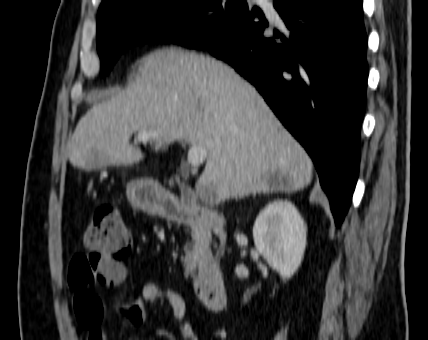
CT of the liver, portal venous phase, sagittal reformat, soft-tissue window.
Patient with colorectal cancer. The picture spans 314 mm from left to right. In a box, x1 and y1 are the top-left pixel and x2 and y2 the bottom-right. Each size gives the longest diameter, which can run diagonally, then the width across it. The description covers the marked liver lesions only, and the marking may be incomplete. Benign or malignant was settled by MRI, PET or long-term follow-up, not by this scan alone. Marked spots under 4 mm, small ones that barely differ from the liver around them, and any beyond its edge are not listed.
Findings: This plane shows at least three marked liver lesions. (1) 26 by 20 mm hypoattenuating lesion in the right lobe, posteriorly, subcapsular, within x1=262 y1=169 x2=293 y2=190. (2) Hypoattenuating lesion, 15 by 14 mm, in the liver, within x1=197 y1=182 x2=218 y2=203. (3) 16 by 12 mm hypoattenuating lesion in the left hepatic lobe, with the plane passing through its right margin, within x1=85 y1=150 x2=106 y2=165. Lesion 1 measures about 35 HU relative to about 80 HU in the background liver.
Conclusion: Multiple liver lesions in both lobes, up to 26 mm here. All are hypoattenuating to the liver.
Outcome: MRI, PET or follow-up imaging showed all of them to be malignant.